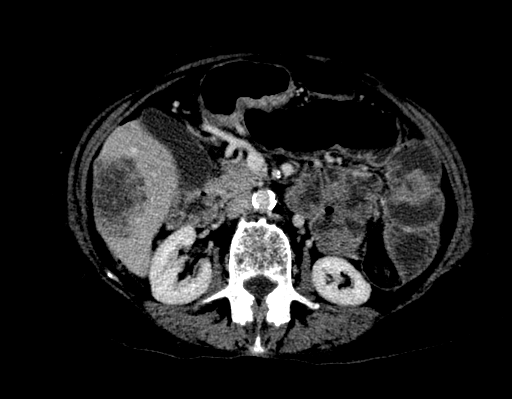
CT of the liver with intravenous contrast, portal venous phase, axial, coronal and sagittal views through a lesion, narrow liver window (level 80, width 200 HU).
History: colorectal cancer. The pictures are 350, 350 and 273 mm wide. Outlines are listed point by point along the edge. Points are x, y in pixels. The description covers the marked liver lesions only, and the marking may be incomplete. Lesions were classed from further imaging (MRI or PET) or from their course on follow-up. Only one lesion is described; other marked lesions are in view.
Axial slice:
This slice shows an oval heterogeneous lesion of about 56 x 41 mm in the right lobe, extending to the liver capsule. Its attenuation varies from about 25 to 65 HU, relative to about 95 HU in the background liver. Outline: (121, 157) (127, 157) (135, 162) (139, 175) (144, 180) (144, 190) (147, 196) (144, 209) (135, 219) (133, 234) (128, 238) (110, 235) (101, 227) (97, 216) (95, 215) (93, 200) (97, 164) (99, 162) (106, 163) (118, 160).
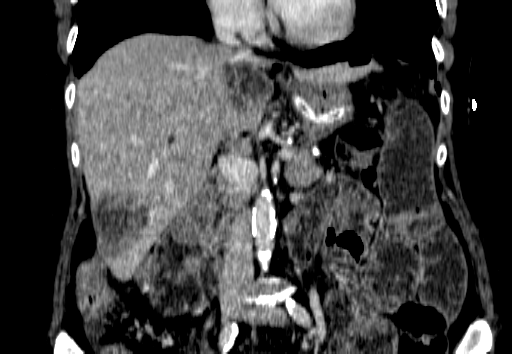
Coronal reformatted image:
47 x 39 mm. Outline: (106, 190) (113, 190) (114, 193) (115, 190) (127, 190) (128, 193) (134, 193) (137, 201) (142, 202) (147, 208) (147, 221) (145, 227) (141, 228) (141, 236) (133, 239) (121, 254) (104, 254) (97, 228) (94, 227) (93, 205) (99, 193) (105, 193).
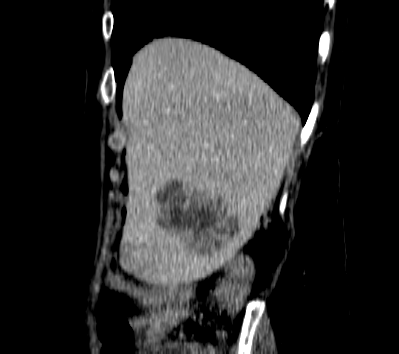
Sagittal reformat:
63 x 44 mm. Its edge follows (169, 178) (181, 178) (201, 193) (217, 193) (218, 196) (222, 196) (227, 202) (228, 210) (237, 214) (240, 222) (235, 236) (230, 236) (221, 248) (215, 248) (213, 254) (198, 254) (195, 248) (186, 245) (186, 240) (182, 236) (175, 236) (167, 227) (162, 227) (156, 193).
Conclusion: Over all its slices, the lesion spans 38 mm transverse, 59 mm anteroposterior and 54 mm craniocaudal, volume about 49 mL.
Final class: Malignant.